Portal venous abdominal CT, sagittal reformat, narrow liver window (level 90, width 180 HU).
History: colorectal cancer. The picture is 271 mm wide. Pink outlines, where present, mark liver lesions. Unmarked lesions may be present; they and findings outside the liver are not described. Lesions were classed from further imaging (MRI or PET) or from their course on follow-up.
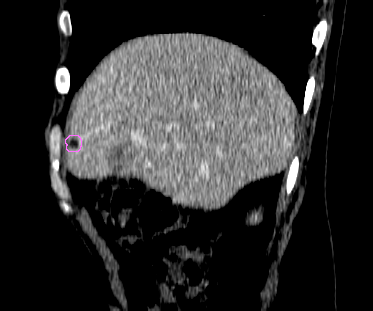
{"findings": "A hypoattenuating lesion is seen in the right lobe, anteriorly; it measures about 9 mm on this plane.", "appearance": "It is too small to characterize.", "impression": "Hypoattenuating lesion in the right lobe, up to 9 mm here.", "outcome": "MRI, PET or follow-up imaging showed it to be benign."}